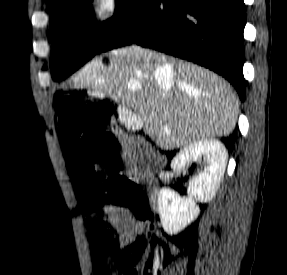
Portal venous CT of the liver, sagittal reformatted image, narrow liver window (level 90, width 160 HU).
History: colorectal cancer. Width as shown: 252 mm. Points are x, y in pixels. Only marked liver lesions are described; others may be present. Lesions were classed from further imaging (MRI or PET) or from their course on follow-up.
An ovoid markedly hypoattenuating lesion is seen in the liver; it measures about 11 by 8 mm on this plane. It has about 85 HU lower attenuation than the background liver (20 versus 105 HU). Its margin is well defined. It lies at (106, 60). On further imaging or long-term follow-up, it proved benign.